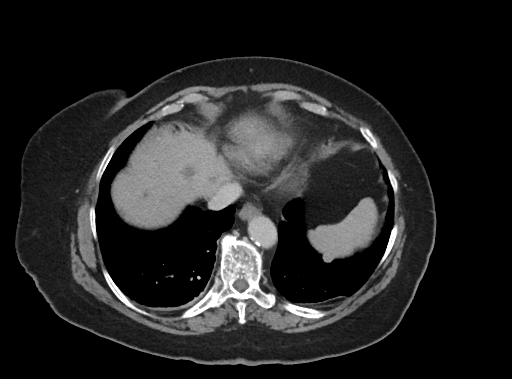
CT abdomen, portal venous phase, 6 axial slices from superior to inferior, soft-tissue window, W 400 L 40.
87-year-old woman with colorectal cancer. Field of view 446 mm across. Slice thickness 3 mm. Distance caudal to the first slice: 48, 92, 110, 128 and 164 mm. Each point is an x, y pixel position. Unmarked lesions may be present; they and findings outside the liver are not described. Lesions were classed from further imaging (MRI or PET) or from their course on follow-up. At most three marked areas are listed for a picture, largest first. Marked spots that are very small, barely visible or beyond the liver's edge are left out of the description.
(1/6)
This slice shows four marked liver lesions. (1) Rounded hypoattenuating lesion, 12 x 11 mm, in the liver, at (189, 172). (2) Hypoattenuating lesion, 14 x 9 mm, about 40 HU, in the liver, at (156, 134). (3) Hypoattenuating lesion, 8 mm, in the liver, at (212, 178). Lesion 3 is too small to characterize. Lesion 1's attenuation is about 35 HU; the background liver is about 80 HU. All of them proved malignant.
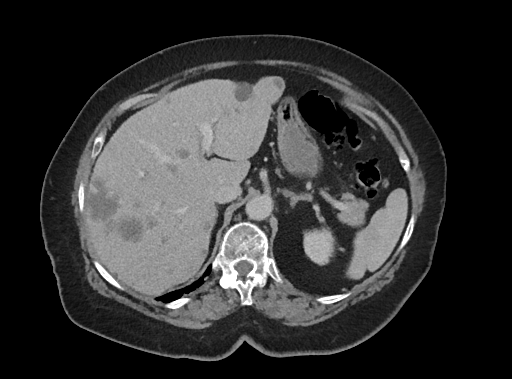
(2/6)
This slice shows at least ten marked liver lesions. (1) 67 x 34 mm irregular heterogeneous lesion in the right hepatic lobe, at (103, 205). (2) 16 x 14 mm rounded markedly hypoattenuating focal lesion in the left liver lobe, subcapsular, about 15 HU, at (242, 92). (3) 12 x 9 mm hypoattenuating lesion in the liver, about 40 HU, at (182, 153). Lesion 1 measures mostly 25 to 50 HU, relative to about 80 HU in the background liver. Malignant: lesions 1 and 3. Benign: lesion 2.
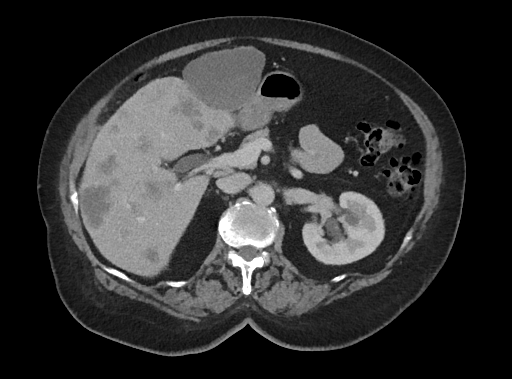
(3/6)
This slice shows at least nine marked areas in the liver. Areas 1 and 3 are parts of one outlined lesion. (1) 71 x 54 mm ovoid markedly hypoattenuating lesion mainly in the left lobe, extending to the liver capsule, at (227, 79). (2) 67 x 29 mm lobulated or irregular heterogeneous lesion in the right hepatic lobe, mostly 25 to 50 HU, at (96, 200). (3) Ovoid hypoattenuating lesion, 25 x 18 mm, about 45 HU, in the liver, at (186, 108). Area 1's attenuation is about 15 HU; the background liver is about 80 HU. All of them were classed as malignant.
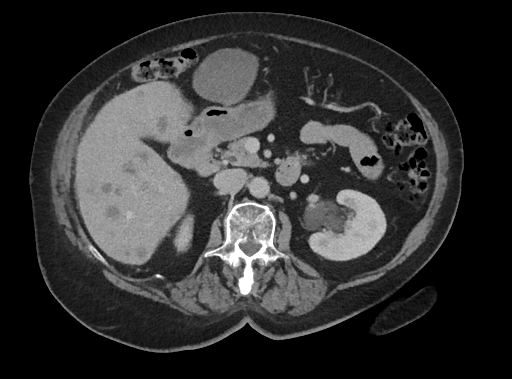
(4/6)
This slice shows at least seven marked liver lesions. (1) Hypoattenuating lesion, 59 x 48 mm, in the left lobe, extending to the liver capsule, at (225, 76). (2) Round hypoattenuating focal lesion, 13 x 12 mm, about 40 HU, in the right lobe, at (113, 212). (3) 13 x 11 mm round hypoattenuating lesion in the right hepatic lobe, about 50 HU, at (144, 158). Lesion 1 measures about 20 HU relative to about 80 HU in the background liver. All of them were classed as malignant.
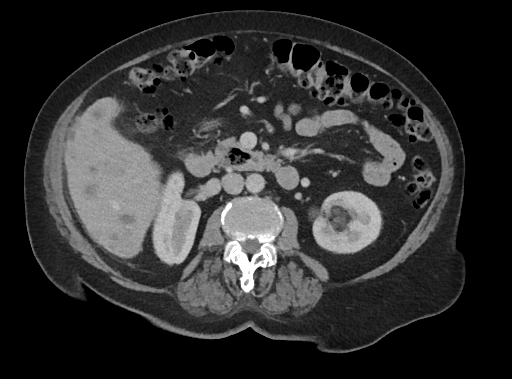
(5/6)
At least six marked liver lesions are seen on this slice. (1) 24 x 8 mm hypoattenuating lesion in the right hepatic lobe, with the slice passing through its superior margin, at (74, 131). (2) 16 x 11 mm oval hypoattenuating lesion in the right hepatic lobe, about 35 HU, at (126, 219). (3) 13 x 11 mm hypoattenuating lesion in the right liver lobe, about 50 HU, at (91, 191). Lesion 1 measures about 50 HU relative to about 80 HU in the background liver. All of them were classed as malignant.
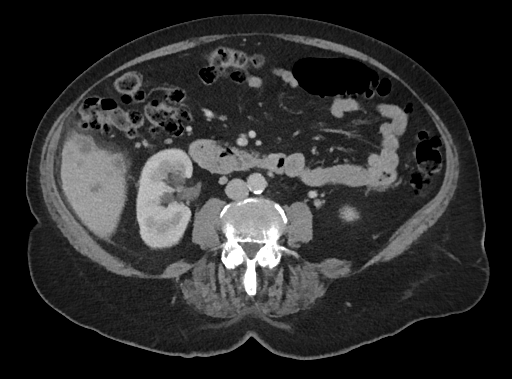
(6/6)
Three focal liver lesions are marked on this slice. (1) Hypoattenuating lesion, 21 x 15 mm, in the right lobe, subcapsular, with the slice passing through its inferior margin, at (84, 144). (2) Oval hypoattenuating lesion, 10 x 7 mm, about 25 HU, in the right hepatic lobe, with the slice passing through its inferior margin, at (118, 163). (3) 10 x 6 mm hypoattenuating lesion in the right liver lobe, at (97, 187). Lesion 1 measures about 35 HU relative to about 75 HU in the background liver. All of them were classed as malignant.
Conclusion: Disseminated liver lesions, more than 15 in both lobes. The largest has a longest axial diameter of 73 mm over all slices and a craniocaudal extent of 56 mm; its volume is about 110 mL.
Outcome: Both malignant and benign lesions are among them.